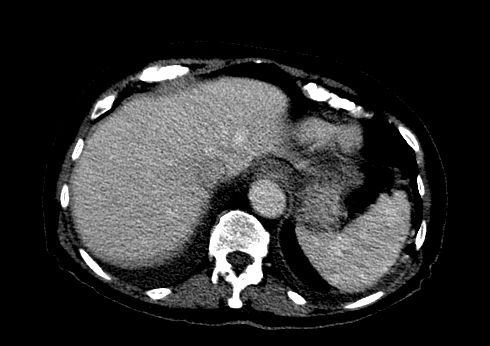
CT abdomen with intravenous contrast, portal venous phase, transverse slice, liver window, W 180 L 90.
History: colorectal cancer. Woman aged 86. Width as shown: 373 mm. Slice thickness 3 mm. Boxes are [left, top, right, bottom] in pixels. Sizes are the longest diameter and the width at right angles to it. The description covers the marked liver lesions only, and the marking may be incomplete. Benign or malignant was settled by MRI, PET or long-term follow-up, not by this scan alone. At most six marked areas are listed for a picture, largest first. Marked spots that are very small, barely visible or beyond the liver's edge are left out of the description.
Liver: No liver lesion is outlined on this slice.